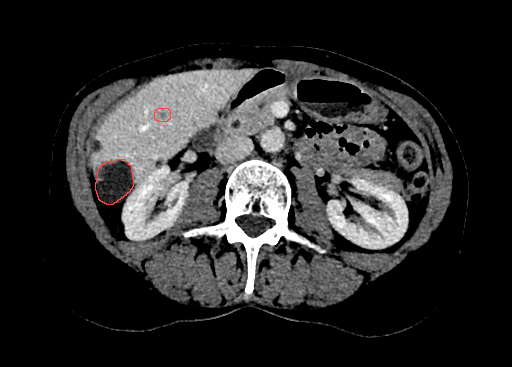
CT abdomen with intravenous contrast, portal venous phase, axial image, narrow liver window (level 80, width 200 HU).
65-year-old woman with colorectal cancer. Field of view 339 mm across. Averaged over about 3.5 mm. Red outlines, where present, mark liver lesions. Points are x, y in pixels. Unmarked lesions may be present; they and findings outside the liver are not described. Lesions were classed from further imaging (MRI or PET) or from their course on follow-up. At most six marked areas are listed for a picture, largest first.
Description: Two focal liver lesions are marked on this slice. (1) 31 by 25 mm markedly hypoattenuating lesion in the right hepatic lobe, in its inferior part, subcapsular, at (115, 179). (2) Hypoattenuating lesion, 8 by 6 mm, in the liver, at (162, 114). Lesion 2 is under 1 cm, too small to characterize on CT. Lesion 1 measures about 10 HU relative to about 115 HU in the background liver. It is well circumscribed.
IMPRESSION: Two liver lesions, the larger 31 mm on this slice.
Final classification: Both were benign.